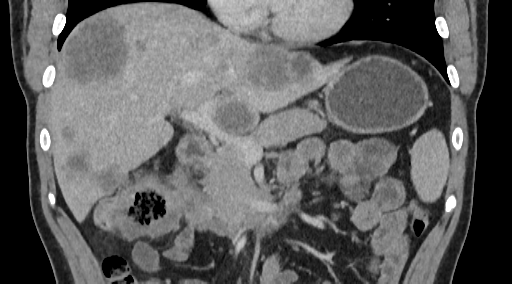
Portal venous liver CT, coronal reformat, soft-tissue window.
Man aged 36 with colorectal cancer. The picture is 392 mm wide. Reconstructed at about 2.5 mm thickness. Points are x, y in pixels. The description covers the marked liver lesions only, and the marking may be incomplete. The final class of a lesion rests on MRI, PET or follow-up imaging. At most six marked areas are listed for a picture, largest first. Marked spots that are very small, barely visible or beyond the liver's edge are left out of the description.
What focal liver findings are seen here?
At least eight marked areas are seen in the liver on this plane. Some of them join outside this plane. (1) Hypoattenuating mass, 6.0 x 4.9 cm, in the right lobe, extending to the liver capsule, at (94, 51). (2) 5.6 x 3.9 cm heterogeneous mass in the liver, mostly 15 to 55 HU, at (273, 67). (3) Round hypoattenuating focal lesion, 2.6 x 2.5 cm, in the liver, at (237, 116). (4) Heterogeneous focal lesion, 2.8 x 2.1 cm, mostly 25 to 55 HU, in the right liver lobe, at (78, 163). (5) Hypoattenuating lesion, 2.5 x 2.2 cm, in the right liver lobe, at (106, 178). (6) Hypoattenuating lesion, 1.1 x 1.0 cm, in the right hepatic lobe, at (68, 132).
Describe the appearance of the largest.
Area 1 has about 50 HU lower attenuation than the background liver (30 versus 80 HU).
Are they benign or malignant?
All of them were malignant.